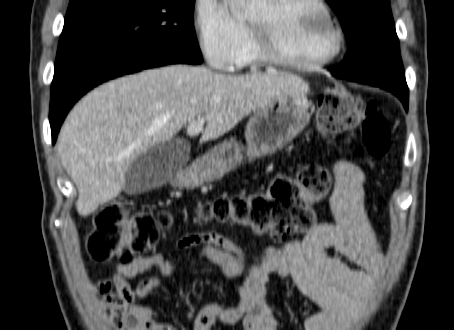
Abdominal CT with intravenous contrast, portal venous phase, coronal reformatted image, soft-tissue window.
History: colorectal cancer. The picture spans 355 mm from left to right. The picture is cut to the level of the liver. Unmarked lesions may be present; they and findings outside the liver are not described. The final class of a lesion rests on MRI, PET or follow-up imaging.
No liver lesion was outlined on this plane. Liver attenuation is about 100 HU.